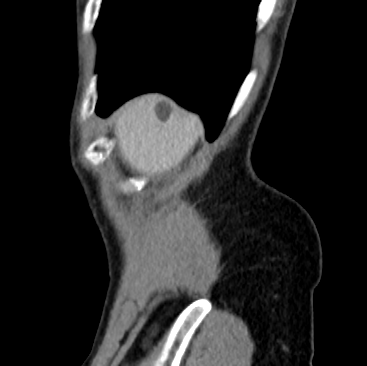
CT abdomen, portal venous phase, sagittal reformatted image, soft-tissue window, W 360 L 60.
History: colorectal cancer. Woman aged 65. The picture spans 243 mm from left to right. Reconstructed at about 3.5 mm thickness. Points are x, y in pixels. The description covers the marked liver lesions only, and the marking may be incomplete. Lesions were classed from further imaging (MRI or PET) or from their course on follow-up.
- Findings: Markedly hypoattenuating lesion in the right liver lobe, about 14 by 11 mm.
- Appearance: It measures about 10 HU relative to about 105 HU in the background liver. It is well circumscribed.
- Position: (163, 108).
- Impression: Markedly hypoattenuating lesion in the right liver lobe, 14 mm on this plane.
- Outcome: Benign lesion.